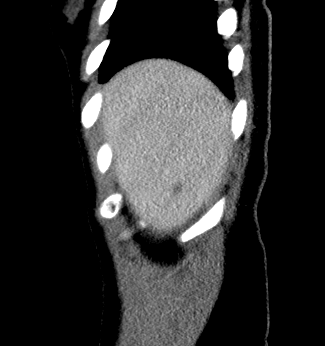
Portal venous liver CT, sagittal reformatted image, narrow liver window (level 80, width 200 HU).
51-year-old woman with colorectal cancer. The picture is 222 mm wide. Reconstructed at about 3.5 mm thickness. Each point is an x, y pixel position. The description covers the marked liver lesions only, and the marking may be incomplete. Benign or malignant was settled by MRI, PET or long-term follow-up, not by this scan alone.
Liver: A hypoattenuating focal lesion is seen in the right liver lobe; it measures about 9 by 6 mm on this plane. It is under 1 cm, too small to characterize on CT. Location on the image: (176, 188).
IMPRESSION: Hypoattenuating focal lesion of 9 mm in the right liver lobe.
Outcome: It was classed as benign on MRI, PET or follow-up.